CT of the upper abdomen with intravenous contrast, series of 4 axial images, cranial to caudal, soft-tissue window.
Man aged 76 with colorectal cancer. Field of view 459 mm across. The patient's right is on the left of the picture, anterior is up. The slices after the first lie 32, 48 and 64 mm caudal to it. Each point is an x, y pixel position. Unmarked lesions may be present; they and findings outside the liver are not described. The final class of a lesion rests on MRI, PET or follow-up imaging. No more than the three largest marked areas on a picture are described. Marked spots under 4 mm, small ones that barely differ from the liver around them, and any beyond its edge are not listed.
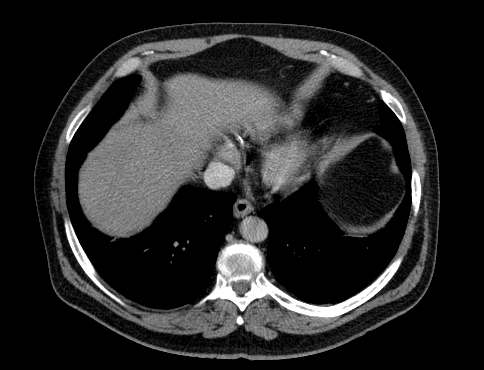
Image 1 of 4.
No liver lesion is outlined on this slice.
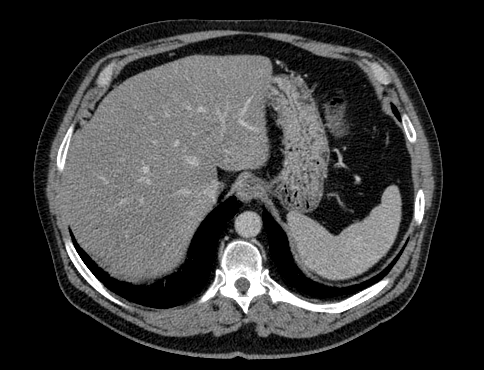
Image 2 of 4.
No liver lesion is outlined on this slice.
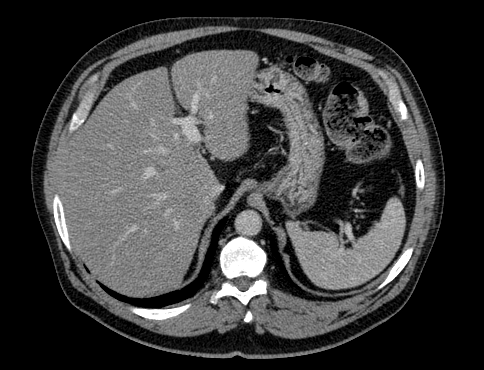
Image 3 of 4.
No focal liver lesion is marked on this slice.
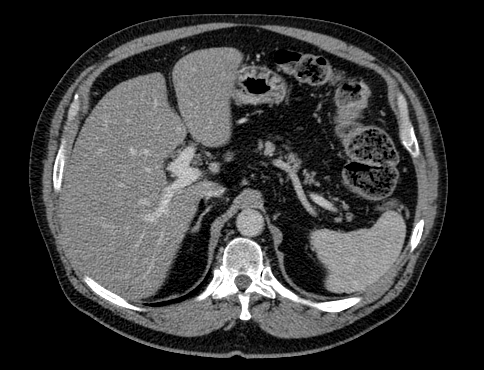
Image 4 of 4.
No liver lesion was outlined on this slice.
Conclusion: No liver lesion was marked on any slice.